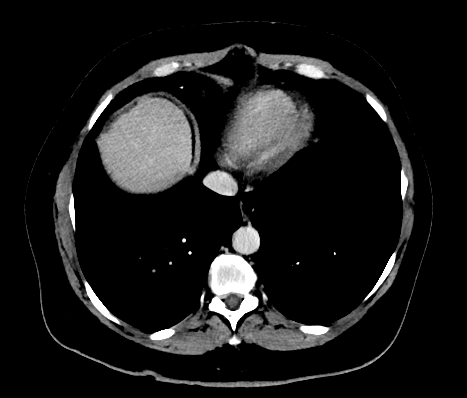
CT abdomen, portal venous phase, 4 axial slices from superior to inferior, liver window.
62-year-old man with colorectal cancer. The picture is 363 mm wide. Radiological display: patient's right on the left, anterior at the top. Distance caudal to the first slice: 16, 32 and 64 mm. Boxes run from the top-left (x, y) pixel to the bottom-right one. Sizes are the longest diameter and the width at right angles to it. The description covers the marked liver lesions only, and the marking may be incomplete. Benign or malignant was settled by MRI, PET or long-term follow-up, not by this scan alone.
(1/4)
No focal lesion was marked in the liver shown.
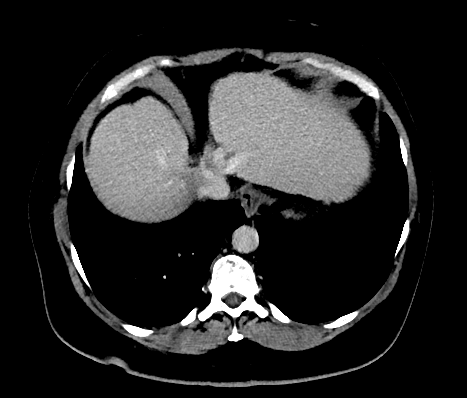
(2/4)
No focal liver lesion is marked on this slice.
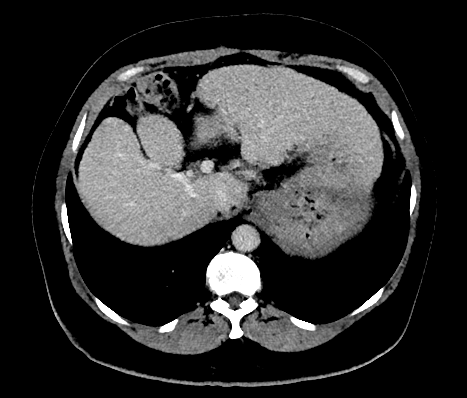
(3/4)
No liver lesion was outlined on this slice.
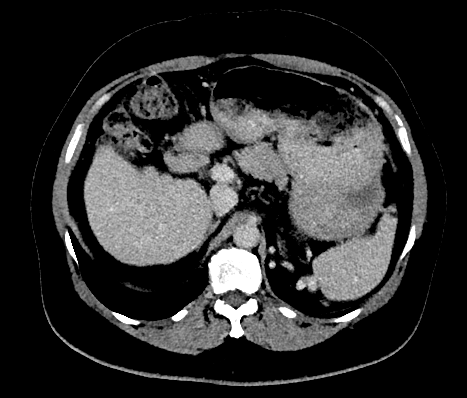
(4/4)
No liver lesion is outlined on this slice.
IMPRESSION: No liver lesion was marked on any slice.